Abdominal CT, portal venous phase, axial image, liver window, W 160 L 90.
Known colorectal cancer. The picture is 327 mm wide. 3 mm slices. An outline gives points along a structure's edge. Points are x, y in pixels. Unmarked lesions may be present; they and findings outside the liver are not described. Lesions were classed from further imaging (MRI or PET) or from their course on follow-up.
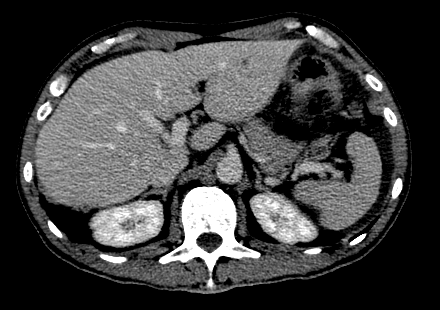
Liver: There is a hypoattenuating focal lesion in the left hepatic lobe, measuring about 6 mm. It is too small to characterize on this CT alone. Its edge follows (244, 58) (246, 59) (247, 63) (243, 66) (240, 62).
Conclusion: Hypoattenuating focal lesion of 6 mm in the left hepatic lobe.
Outcome: MRI, PET or follow-up imaging showed it to be malignant.